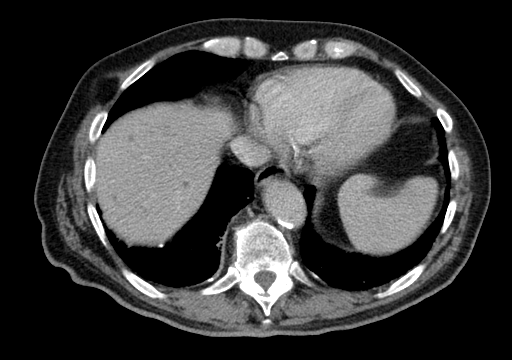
CT of the upper abdomen with intravenous contrast, portal venous phase, series of 4 axial images, cranial to caudal, abdominal window (level 50, width 350 HU).
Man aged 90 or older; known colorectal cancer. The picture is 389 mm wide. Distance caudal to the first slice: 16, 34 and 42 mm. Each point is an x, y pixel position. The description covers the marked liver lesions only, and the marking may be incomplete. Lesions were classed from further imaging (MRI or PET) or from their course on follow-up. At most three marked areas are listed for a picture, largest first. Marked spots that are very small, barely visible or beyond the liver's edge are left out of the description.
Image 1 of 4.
This slice shows at least two marked liver lesions. (1) 8 x 6 mm hypoattenuating lesion in the right hepatic lobe, near the hepatic dome, at (186, 183). (2) Hypoattenuating lesion, 6 mm, in the right lobe, near the hepatic dome, at (114, 198). They are too small to characterize.
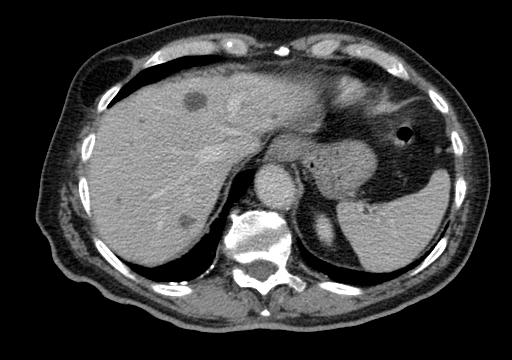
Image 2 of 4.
This slice shows at least five marked liver lesions. (1) Markedly hypoattenuating lesion, 22 x 18 mm, in the liver, at (193, 101). (2) Rounded hypoattenuating focal lesion, 12 x 12 mm, about 25 HU, in the right lobe, posteriorly, with the slice passing through its superior margin, at (186, 221). (3) 6 mm hypoattenuating focal lesion in the right lobe, at (119, 200). Lesion 3 is too small to characterize on this CT alone. Lesion 1's attenuation is about 15 HU; the background liver is about 95 HU. It is well circumscribed.
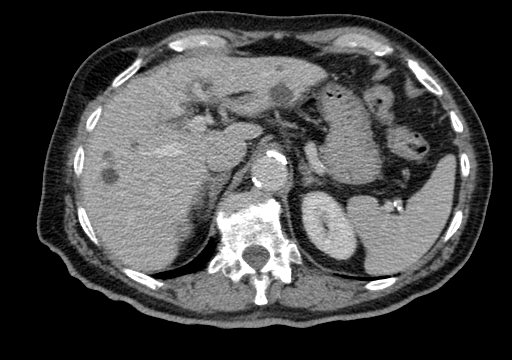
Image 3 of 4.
At least five marked liver lesions are seen on this slice. (1) Lobulated or irregular hypoattenuating focal lesion, 27 x 14 mm, in the right hepatic lobe, at (109, 176). (2) Ovoid markedly hypoattenuating lesion, 19 x 14 mm, about 15 HU, in the left hepatic lobe, at (281, 93). (3) Hypoattenuating lesion, 7 mm, in the left hepatic lobe, at (280, 67). Lesion 3 is too small to characterize on this CT alone. Lesion 1 has about 85 HU lower attenuation than the background liver (10 versus 95 HU). It is well circumscribed.
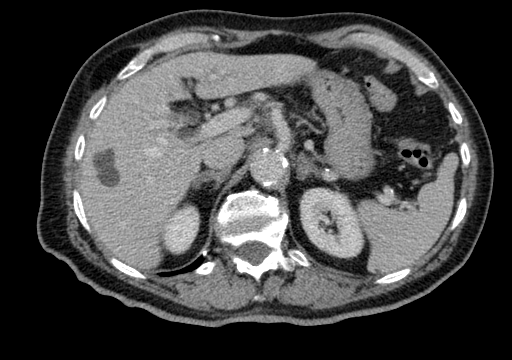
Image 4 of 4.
This slice shows a markedly hypoattenuating lesion of about 30 x 23 mm in the right hepatic lobe. It has about 85 HU lower attenuation than the background liver (10 versus 95 HU). It is well circumscribed.
Summary: Disseminated liver lesions, more than 15 in both lobes. Over all its slices, the largest spans 22 mm transverse, 29 mm anteroposterior and 28 mm craniocaudal, volume about 7.3 mL.
Outcome: All of them proved benign.